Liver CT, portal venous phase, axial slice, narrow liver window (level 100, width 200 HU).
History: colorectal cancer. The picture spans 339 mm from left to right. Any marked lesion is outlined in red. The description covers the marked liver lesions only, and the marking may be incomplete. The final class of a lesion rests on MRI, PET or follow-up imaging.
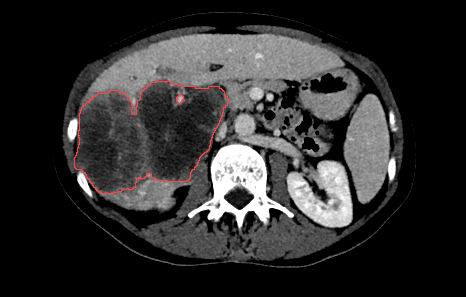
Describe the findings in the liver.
Heterogeneous lesion mostly in the right hepatic lobe, about 12.1 x 8.4 cm.
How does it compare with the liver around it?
It measures mostly 25 to 55 HU, relative to about 105 HU in the background liver.
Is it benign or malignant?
Malignant.